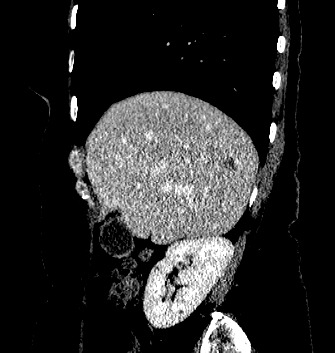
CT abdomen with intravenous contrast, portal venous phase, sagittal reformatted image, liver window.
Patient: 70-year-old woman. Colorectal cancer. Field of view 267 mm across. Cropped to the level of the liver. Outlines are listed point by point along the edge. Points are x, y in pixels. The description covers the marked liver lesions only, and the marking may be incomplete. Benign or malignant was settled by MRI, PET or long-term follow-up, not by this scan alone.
Findings: There is a hypoattenuating focal lesion in the right hepatic lobe, posteriorly, measuring about 14 by 10 mm. It measures about 60 HU relative to about 105 HU in the background liver. Its outline runs through (226, 157) (232, 157) (234, 159) (234, 166) (238, 168) (225, 168) (225, 164) (221, 162).
Summary: Hypoattenuating focal lesion of 14 mm in the right hepatic lobe.
Outcome: Malignant.